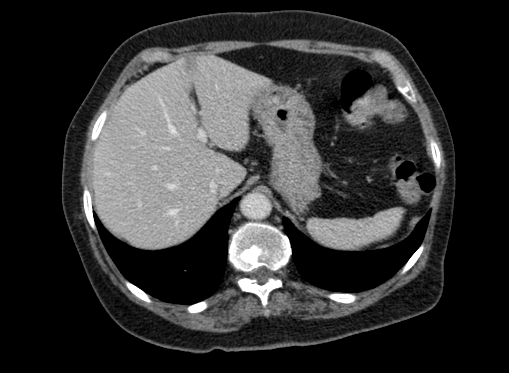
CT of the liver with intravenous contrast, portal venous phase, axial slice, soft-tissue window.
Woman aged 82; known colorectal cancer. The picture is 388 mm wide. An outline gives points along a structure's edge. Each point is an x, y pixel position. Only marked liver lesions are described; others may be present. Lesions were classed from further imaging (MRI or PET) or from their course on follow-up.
Findings: Hypoattenuating lesion in the liver, about 12 x 11 mm. It measures about 70 HU relative to about 110 HU in the background liver. Its outline runs through 188,56 192,57 196,63 194,69 187,70 181,65 184,59.
Summary: Hypoattenuating lesion in the liver, up to 12 mm here.
Result of further work-up: It proved benign.